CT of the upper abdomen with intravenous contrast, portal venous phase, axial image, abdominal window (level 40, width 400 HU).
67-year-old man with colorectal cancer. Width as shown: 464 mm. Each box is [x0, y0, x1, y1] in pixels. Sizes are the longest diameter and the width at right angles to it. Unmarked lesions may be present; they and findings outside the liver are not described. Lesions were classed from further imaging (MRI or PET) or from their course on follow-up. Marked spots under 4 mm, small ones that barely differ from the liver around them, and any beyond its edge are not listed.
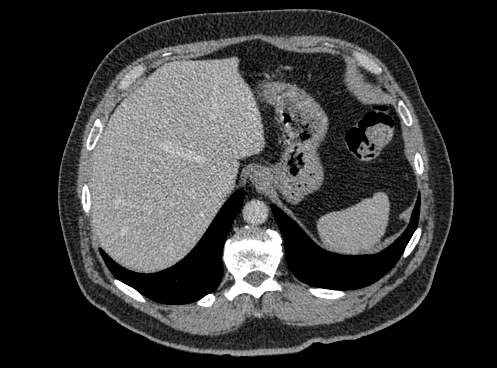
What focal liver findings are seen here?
No focal liver lesion is marked on this slice. Liver attenuation is about 90 HU.